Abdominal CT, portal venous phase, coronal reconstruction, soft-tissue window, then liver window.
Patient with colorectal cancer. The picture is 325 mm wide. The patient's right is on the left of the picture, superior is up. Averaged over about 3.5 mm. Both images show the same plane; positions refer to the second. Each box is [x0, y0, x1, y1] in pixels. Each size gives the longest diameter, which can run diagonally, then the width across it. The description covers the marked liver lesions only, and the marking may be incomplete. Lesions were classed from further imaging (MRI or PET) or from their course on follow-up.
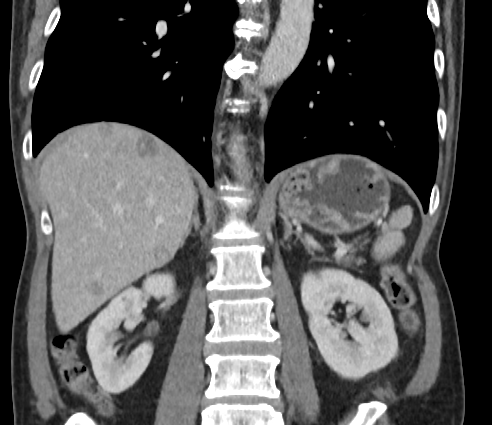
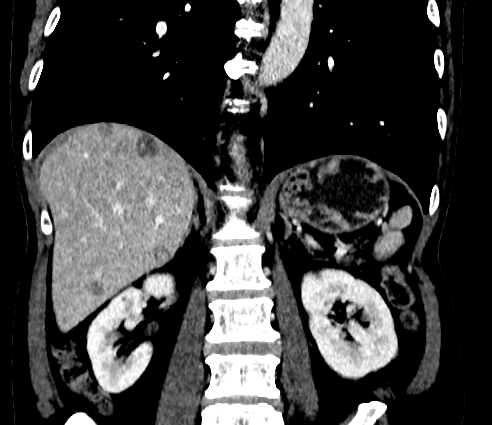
Liver: Four marked liver lesions are seen on this plane. (1) 18 x 16 mm rounded hypoattenuating focal lesion in the right hepatic lobe, subcapsular, within [133, 133, 159, 157]. (2) Round mildly hypoattenuating focal lesion, 13 x 12 mm, about 85 HU, in the right hepatic lobe, subcapsular, within [152, 245, 171, 263]. (3) 13 x 10 mm mildly hypoattenuating lesion in the right liver lobe, subcapsular, about 75 HU, within [98, 124, 115, 137]. (4) 13 x 10 mm hypoattenuating lesion in the right lobe, about 70 HU, with the plane passing through its posterior margin, within [86, 277, 103, 295]. Lesion 1's attenuation is about 55 HU; the background liver is about 95 HU.
Summary: Four liver lesions in the right lobe, the largest 18 mm on this plane. All are hypoattenuating to the liver.
Outcome: All of them were classed as malignant on MRI, PET or follow-up.